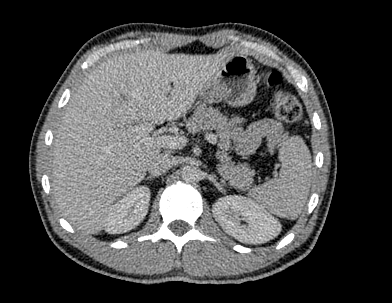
Contrast-enhanced liver CT, axial, coronal and sagittal views through a lesion, abdominal window (level 50, width 350 HU).
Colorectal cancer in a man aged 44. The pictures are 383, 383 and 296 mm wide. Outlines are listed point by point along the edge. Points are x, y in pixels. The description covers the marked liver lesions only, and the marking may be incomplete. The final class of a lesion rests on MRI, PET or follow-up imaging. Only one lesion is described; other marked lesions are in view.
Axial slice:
This slice shows a rounded hypoattenuating lesion of about 1.2 x 1.0 cm in the liver. Its attenuation is about 55 HU; the background liver is about 90 HU. Its edge follows (122, 92) (127, 92) (130, 94) (130, 98) (127, 101) (121, 101) (119, 98) (119, 94).
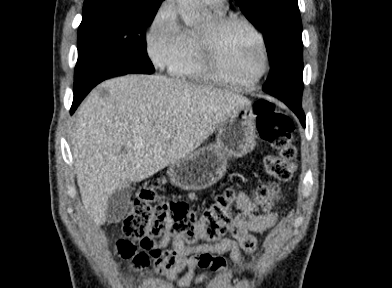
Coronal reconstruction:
1.1 x 1.0 cm. Its outline runs through (121, 146) (127, 146) (128, 147) (129, 150) (128, 154) (120, 154) (119, 148).
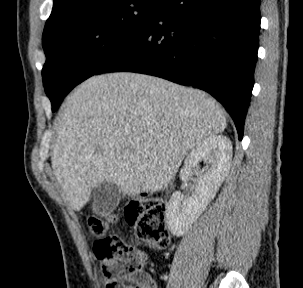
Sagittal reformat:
1.1 x 1.0 cm. Outline: (94, 146) (100, 146) (102, 148) (102, 153) (101, 154) (93, 154) (93, 147).
Conclusion: Over all slices, the lesion is 1.4 x 1.2 x 0.8 cm in extent (transverse x anteroposterior x craniocaudal), about 0.64 mL.
Outcome: It was classed as malignant on MRI, PET or follow-up.